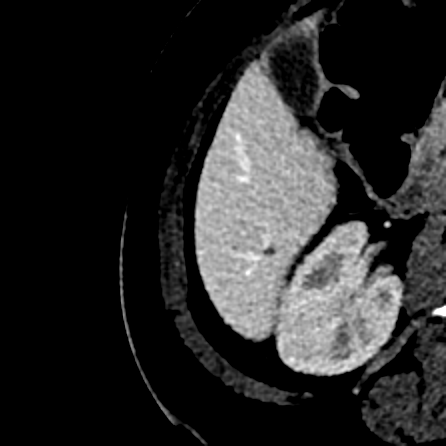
CT of the upper abdomen with intravenous contrast, portal venous phase, zoomed axial slice, narrow liver window (level 90, width 150 HU).
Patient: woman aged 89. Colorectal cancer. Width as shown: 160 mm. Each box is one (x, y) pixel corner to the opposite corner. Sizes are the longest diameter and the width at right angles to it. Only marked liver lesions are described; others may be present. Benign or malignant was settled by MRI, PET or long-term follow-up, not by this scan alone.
Hypoattenuating focal lesion in the right lobe, about 0.5 x 0.3 cm. It is too small to characterize. Position: (262, 248) to (275, 255). It was classed as benign on MRI, PET or follow-up.